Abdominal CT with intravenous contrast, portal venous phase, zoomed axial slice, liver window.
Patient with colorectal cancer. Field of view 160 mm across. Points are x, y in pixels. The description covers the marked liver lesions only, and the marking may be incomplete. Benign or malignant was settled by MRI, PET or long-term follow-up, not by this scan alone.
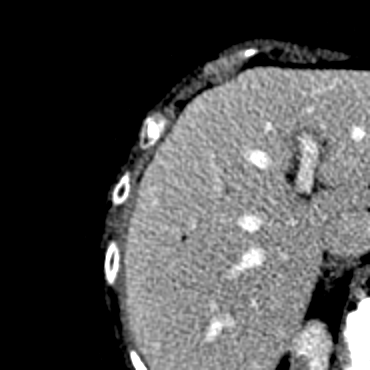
- Findings: Hypoattenuating focal lesion in the right lobe, about 4 mm.
- Appearance: It is too small to characterize on this CT alone.
- Position: (183, 239).
- Impression: Hypoattenuating focal lesion in the right lobe, 4 mm on this slice.
- Outcome: It was classed as benign on MRI, PET or follow-up.